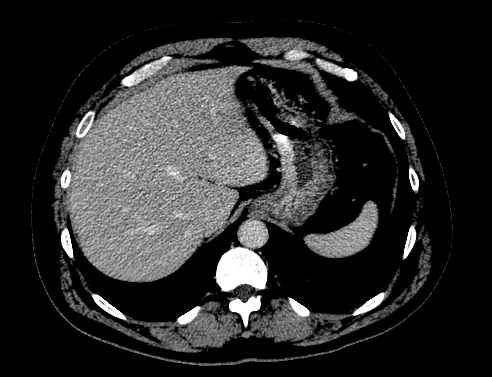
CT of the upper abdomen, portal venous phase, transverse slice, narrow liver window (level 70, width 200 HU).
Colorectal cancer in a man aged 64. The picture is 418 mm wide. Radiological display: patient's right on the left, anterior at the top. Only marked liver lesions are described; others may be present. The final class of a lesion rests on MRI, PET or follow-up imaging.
No liver lesion was outlined on this slice. Liver attenuation is about 80 HU.